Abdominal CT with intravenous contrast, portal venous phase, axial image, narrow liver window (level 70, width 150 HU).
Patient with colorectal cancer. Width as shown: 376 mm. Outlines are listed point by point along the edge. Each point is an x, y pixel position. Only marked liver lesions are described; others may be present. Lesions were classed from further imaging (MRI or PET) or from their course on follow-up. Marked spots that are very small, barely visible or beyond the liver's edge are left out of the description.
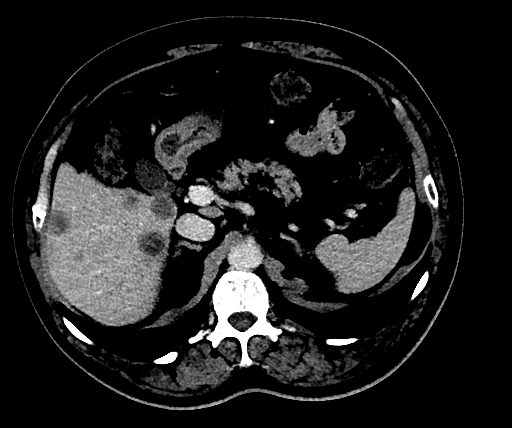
Liver: This slice shows at least four marked areas in the liver. Areas 3 and 4 are parts of one outlined lesion. (1) Round heterogeneous focal lesion, 20 x 17 mm, in the right liver lobe, outline 154,231 160,233 165,246 158,253 149,254 139,248 138,240 143,234. (2) 20 x 15 mm ovoid hypoattenuating lesion in the right lobe, about 50 HU, outline 54,209 61,210 70,221 68,229 57,236 55,236 50,229 50,217 51,212. (3) Hypoattenuating lesion, 19 x 15 mm, about 40 HU, in the liver, outline 163,195 168,197 168,200 174,211 173,215 167,219 157,217 151,208 152,202 156,198. (4) 10 x 9 mm hypoattenuating focal lesion in the right lobe, about 45 HU, outline 132,193 137,196 139,201 134,205 129,206 127,203 127,197. Area 1 measures mostly 20 to 40 HU, relative to about 80 HU in the background liver.
Impression: Multiple liver lesions, up to 20 mm here.
Final classification: All of them were malignant.